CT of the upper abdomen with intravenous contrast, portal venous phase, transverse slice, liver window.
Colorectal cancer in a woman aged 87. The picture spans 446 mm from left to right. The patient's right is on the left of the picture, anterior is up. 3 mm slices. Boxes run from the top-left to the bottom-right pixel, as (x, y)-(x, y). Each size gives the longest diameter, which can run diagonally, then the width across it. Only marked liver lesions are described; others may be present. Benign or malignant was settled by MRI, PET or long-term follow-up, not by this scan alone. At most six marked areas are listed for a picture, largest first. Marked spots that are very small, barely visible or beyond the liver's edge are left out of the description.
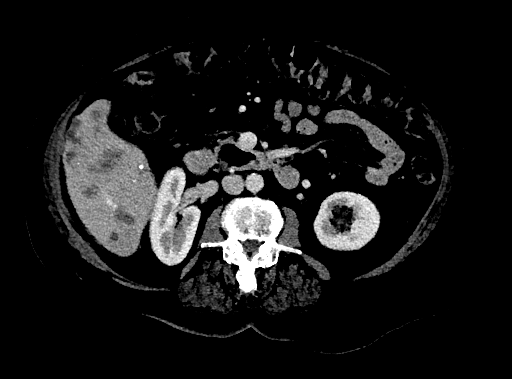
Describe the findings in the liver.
This slice shows at least seven marked areas in the liver. Areas 2 and 6 are parts of one outlined lesion. (1) 2.7 x 1.7 cm ovoid hypoattenuating lesion in the right lobe, within (98, 150)-(121, 172). (2) 2.7 x 1.2 cm heterogeneous focal lesion in the right lobe, subcapsular, mostly 30 to 65 HU, within (69, 116)-(81, 146). (3) 2.0 x 1.3 cm ovoid hypoattenuating lesion in the right liver lobe, within (115, 208)-(135, 226). (4) Hypoattenuating focal lesion, 1.2 x 1.0 cm, in the right liver lobe, within (85, 186)-(96, 198). (5) 1.2 x 0.9 cm mildly hyperattenuating lesion in the right lobe, subcapsular, within (136, 163)-(149, 174). (6) Ovoid hypoattenuating focal lesion, 1.1 x 0.8 cm, in the right lobe, within (65, 152)-(74, 162).
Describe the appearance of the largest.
Area 1 has about 30 HU lower attenuation than the background liver (50 versus 80 HU).
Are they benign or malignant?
All of them proved malignant.